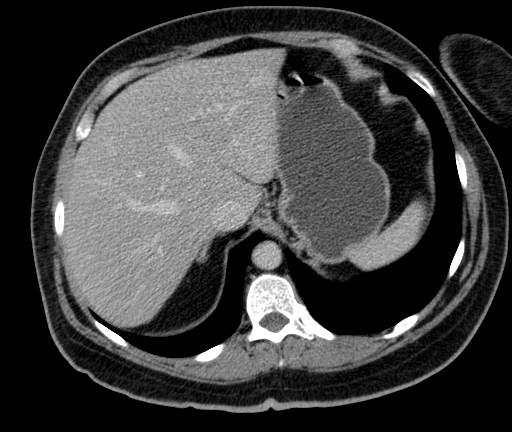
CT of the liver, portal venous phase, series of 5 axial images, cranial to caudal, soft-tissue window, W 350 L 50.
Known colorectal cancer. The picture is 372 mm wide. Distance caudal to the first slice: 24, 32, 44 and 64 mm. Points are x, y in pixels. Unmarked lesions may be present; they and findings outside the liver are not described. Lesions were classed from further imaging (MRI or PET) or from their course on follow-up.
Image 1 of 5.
No focal liver lesion is marked on this slice. The liver measures about 85 HU.
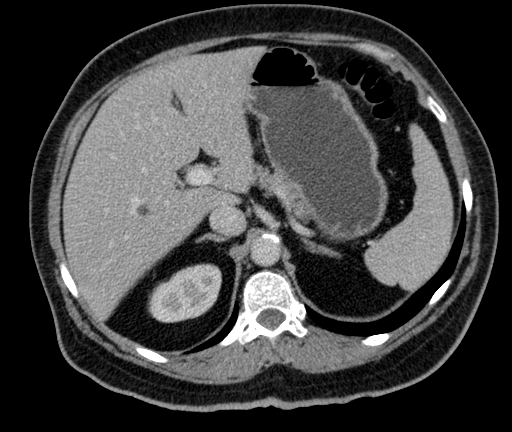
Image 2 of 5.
This slice shows a hypoattenuating focal lesion of about 0.8 cm in the right hepatic lobe. This slice passes through the superior margin of the lesion. It lies at (143, 211).
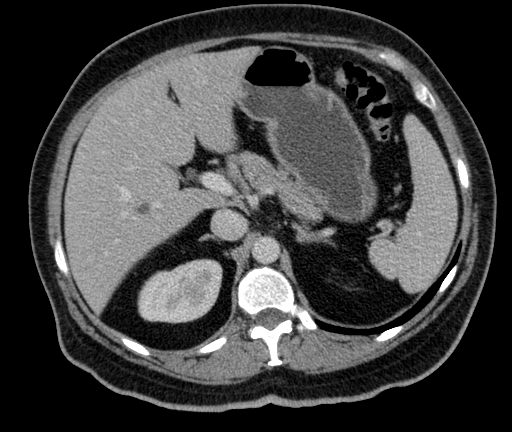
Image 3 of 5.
Markedly hypoattenuating focal lesion in the right hepatic lobe, about 1.2 x 0.9 cm. It measures about 20 HU relative to about 90 HU in the background liver. It is well circumscribed. It lies at (143, 209).
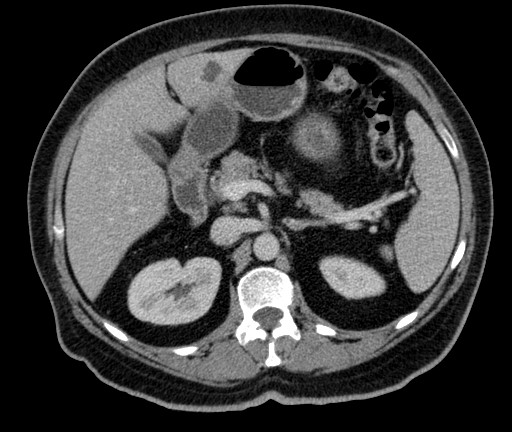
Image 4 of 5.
Ovoid markedly hypoattenuating lesion in the left liver lobe, about 1.8 x 1.3 cm. It measures about 10 HU relative to about 80 HU in the background liver. Its margin is well defined.
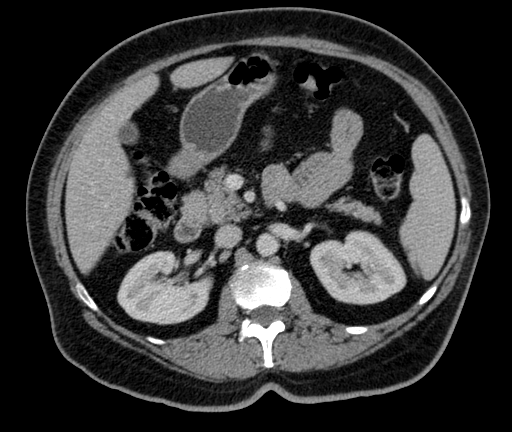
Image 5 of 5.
This slice shows a hypoattenuating lesion of about 0.5 x 0.3 cm in the right lobe, in its inferior part, subcapsular. This slice passes through the inferior margin of the lesion. It is under 1 cm, too small to characterize on CT. Position: (128, 174).
Impression: These slices show three marked liver lesions in both lobes. Over all slices, the largest is 1.7 x 1.8 x 1.6 cm in extent (transverse x anteroposterior x craniocaudal), about 2 mL.
Outcome: All of them were benign.